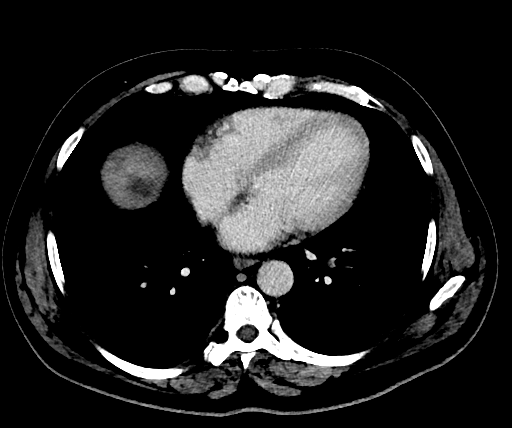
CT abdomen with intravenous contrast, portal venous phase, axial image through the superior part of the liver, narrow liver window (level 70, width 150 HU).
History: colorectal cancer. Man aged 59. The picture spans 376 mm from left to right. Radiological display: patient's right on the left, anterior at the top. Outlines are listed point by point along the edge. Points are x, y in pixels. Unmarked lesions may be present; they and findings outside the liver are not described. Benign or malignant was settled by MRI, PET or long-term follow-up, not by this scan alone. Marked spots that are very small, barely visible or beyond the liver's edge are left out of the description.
Description: There is a hypoattenuating focal lesion in the right lobe, measuring about 1.9 x 1.5 cm. It has about 35 HU lower attenuation than the adjacent liver (25 versus 60 HU). Outline: (134, 177) (148, 179) (155, 184) (149, 196) (139, 197) (132, 192) (131, 179).
Conclusion: Hypoattenuating focal lesion in the right lobe, up to 1.9 cm here.
Outcome: On further imaging or long-term follow-up, it proved malignant.